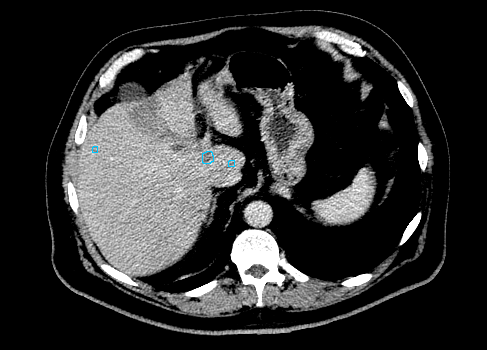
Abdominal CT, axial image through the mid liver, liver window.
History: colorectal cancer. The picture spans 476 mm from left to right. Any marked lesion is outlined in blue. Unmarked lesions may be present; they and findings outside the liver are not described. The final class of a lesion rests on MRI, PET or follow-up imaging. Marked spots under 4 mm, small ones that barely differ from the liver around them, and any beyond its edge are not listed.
{"findings": "There is a hypoattenuating lesion in the liver, measuring about 9 mm.", "appearance": "It is too small to characterize.", "impression": "Hypoattenuating lesion in the liver, up to 9 mm here.", "outcome": "MRI, PET or follow-up imaging showed it to be benign."}